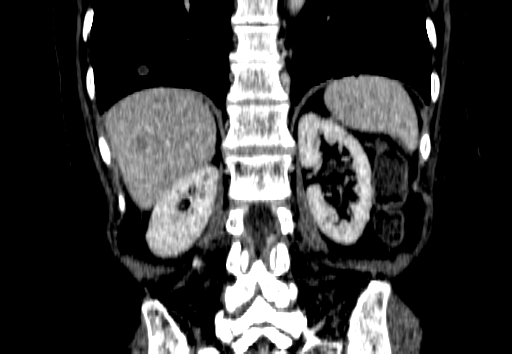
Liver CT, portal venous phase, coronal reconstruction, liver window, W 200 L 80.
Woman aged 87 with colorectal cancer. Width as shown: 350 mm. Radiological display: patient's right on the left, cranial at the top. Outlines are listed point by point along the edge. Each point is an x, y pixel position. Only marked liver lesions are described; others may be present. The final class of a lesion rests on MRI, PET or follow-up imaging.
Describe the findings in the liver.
Rounded hypoattenuating lesion in the right liver lobe, about 11 x 11 mm.
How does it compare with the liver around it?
It has about 25 HU lower attenuation than the background liver (70 versus 95 HU).
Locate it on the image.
Its edge follows 136,135 147,135 147,148 135,148 134,140.
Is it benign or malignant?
On further imaging or long-term follow-up, it proved malignant.